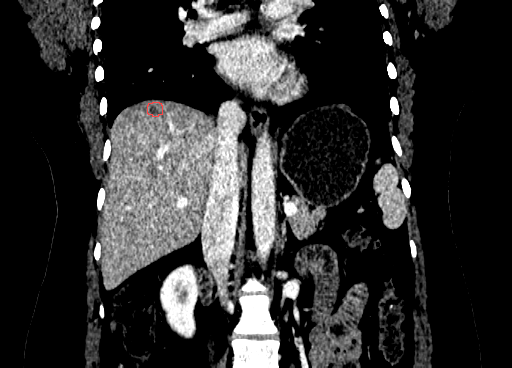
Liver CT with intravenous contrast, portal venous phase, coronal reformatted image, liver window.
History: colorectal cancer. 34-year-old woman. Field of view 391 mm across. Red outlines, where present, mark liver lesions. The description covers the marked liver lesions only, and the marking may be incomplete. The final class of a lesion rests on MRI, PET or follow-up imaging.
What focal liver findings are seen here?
A hypoattenuating focal lesion is seen in the right liver lobe, near the dome; it measures about 1.0 x 0.8 cm on this plane.
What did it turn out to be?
It proved benign.